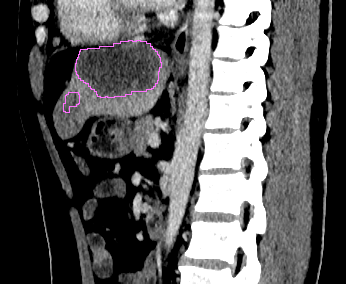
Portal venous CT of the liver, sagittal reformat, narrow liver window (level 80, width 200 HU).
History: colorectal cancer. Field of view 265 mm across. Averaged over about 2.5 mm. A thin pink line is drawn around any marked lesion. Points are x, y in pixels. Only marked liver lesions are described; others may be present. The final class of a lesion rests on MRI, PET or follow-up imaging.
- Findings: Two focal liver lesions are marked on this plane. (1) 65 x 42 mm ovoid hypoattenuating mass lesion in the liver, at (130, 66). (2) 14 x 8 mm mildly hypoattenuating lesion in the left liver lobe, about 55 HU, at (73, 98).
- Appearance: Lesion 1's attenuation is about 30 HU; the adjacent liver is about 85 HU.
- Impression: Two liver lesions, the larger 65 mm on this plane.
- Outcome: On further imaging or long-term follow-up, both proved malignant.